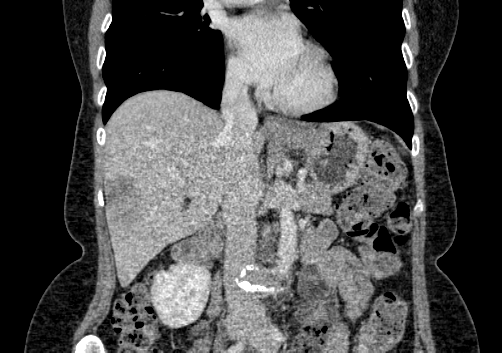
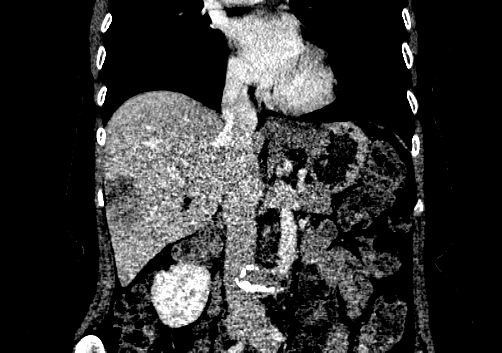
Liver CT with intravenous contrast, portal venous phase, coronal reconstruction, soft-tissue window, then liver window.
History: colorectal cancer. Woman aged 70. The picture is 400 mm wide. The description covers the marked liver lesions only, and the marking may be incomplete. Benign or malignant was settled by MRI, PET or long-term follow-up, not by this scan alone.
{"findings": "Hypoattenuating mass in the right lobe, about 46 by 28 mm.", "appearance": "It has about 35 HU lower attenuation than the background liver (70 versus 105 HU).", "impression": "Hypoattenuating mass in the right lobe, 46 mm on this plane.", "outcome": "Malignant lesion."}